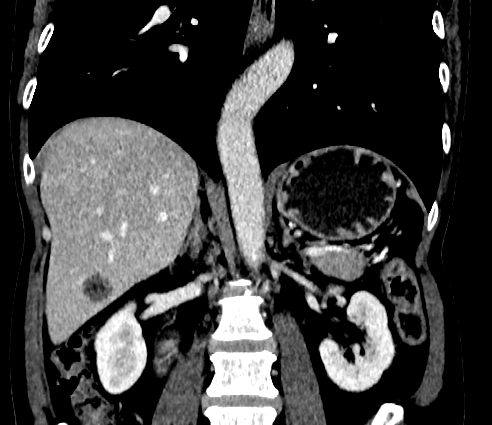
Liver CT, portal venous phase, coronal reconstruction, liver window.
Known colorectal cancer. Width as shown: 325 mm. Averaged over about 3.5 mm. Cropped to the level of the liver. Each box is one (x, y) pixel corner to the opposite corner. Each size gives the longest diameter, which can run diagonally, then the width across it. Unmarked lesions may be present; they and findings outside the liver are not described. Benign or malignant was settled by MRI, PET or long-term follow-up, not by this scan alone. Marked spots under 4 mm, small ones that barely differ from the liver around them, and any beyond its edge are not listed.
{"findings": "Round heterogeneous lesion in the right liver lobe, about 21 by 19 mm.", "appearance": "Most of it measures between 30 and 55 HU, relative to about 105 HU in the background liver.", "position": "It lies within (81, 274) to (112, 301).", "impression": "Round heterogeneous lesion in the right liver lobe, up to 21 mm here.", "outcome": "It was classed as malignant on MRI, PET or follow-up."}